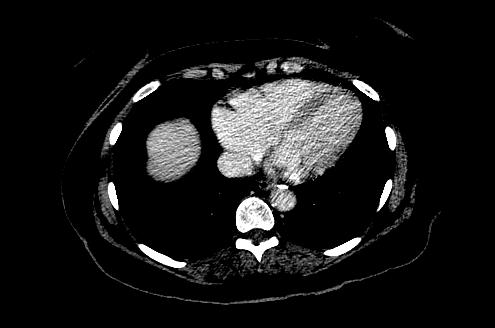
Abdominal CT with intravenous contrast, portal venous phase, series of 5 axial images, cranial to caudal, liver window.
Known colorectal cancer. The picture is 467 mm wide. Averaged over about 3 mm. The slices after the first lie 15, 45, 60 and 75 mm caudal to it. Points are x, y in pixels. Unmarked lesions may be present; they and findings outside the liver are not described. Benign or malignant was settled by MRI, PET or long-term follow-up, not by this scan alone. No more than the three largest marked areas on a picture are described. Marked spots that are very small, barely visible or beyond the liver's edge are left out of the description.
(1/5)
No focal liver lesion is marked on this slice.
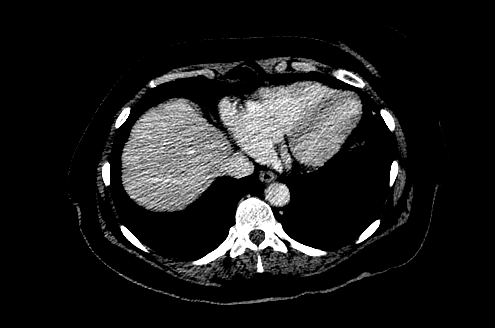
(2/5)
No focal liver lesion is marked on this slice.
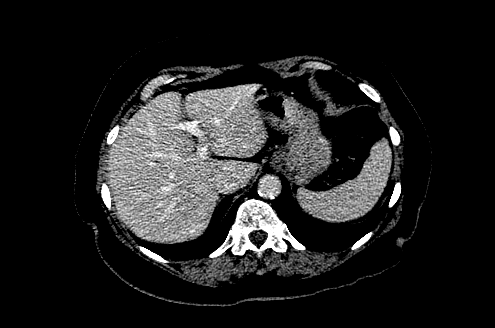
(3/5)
No focal lesion was marked in the liver shown.
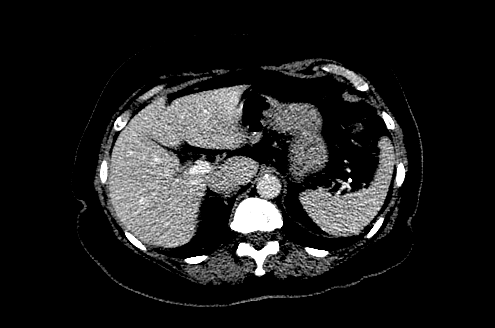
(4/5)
No liver lesion is outlined on this slice.
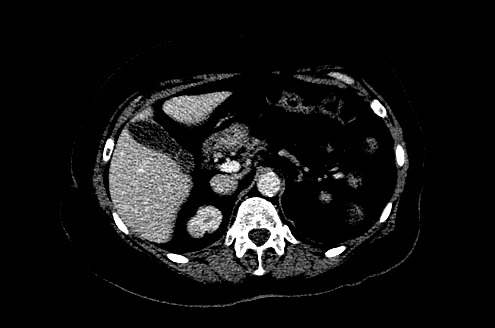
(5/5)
No liver lesion is outlined on this slice.
Impression: No focal liver lesion is marked in this scan.